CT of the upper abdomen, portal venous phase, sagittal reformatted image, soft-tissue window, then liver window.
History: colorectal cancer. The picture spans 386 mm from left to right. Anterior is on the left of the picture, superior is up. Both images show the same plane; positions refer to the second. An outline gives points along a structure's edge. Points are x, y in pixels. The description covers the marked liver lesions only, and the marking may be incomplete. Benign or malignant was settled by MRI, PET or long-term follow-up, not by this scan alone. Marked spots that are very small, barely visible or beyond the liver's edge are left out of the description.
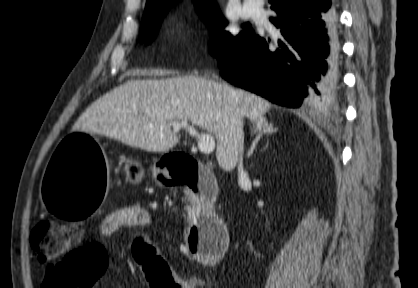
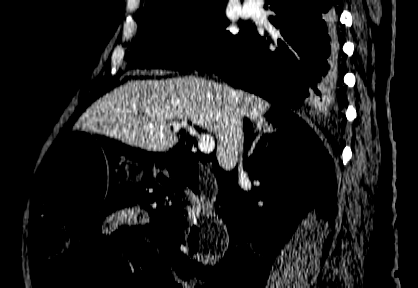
- Findings: No focal lesion was marked in the liver shown. Liver attenuation is about 85 HU.